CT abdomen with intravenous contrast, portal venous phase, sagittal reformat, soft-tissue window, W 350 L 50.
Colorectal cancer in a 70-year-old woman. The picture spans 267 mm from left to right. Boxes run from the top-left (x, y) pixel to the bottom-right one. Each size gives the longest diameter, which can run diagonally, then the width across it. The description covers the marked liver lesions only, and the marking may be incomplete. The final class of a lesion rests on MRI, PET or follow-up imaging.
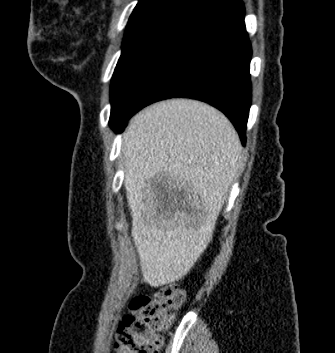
There is a heterogeneous lesion in the right liver lobe, measuring about 54 x 54 mm. Most of it measures between 30 and 80 HU, relative to about 105 HU in the background liver. Its bounding box is (141, 171) to (205, 231). It was classed as malignant.